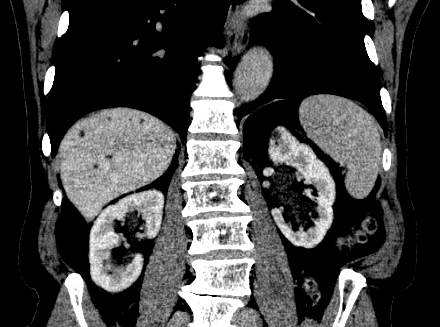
CT of the liver with intravenous contrast, portal venous phase, coronal reconstruction, liver window, W 180 L 120.
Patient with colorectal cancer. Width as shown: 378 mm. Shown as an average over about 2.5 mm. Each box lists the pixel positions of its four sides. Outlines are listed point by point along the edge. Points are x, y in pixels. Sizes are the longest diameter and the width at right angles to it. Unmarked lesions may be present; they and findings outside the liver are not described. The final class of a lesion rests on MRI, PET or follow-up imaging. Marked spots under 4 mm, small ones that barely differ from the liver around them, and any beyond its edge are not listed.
This plane shows at least five marked liver lesions. (1) 8 mm hypoattenuating focal lesion in the right lobe, outline (80, 128) (83, 128) (85, 131) (83, 136) (80, 136) (78, 133) (78, 130). (2) 6 x 4 mm hypoattenuating lesion in the right liver lobe, outline (105, 155) (111, 155) (110, 157) (111, 158) (107, 158). (3) 6 x 4 mm hypoattenuating focal lesion in the right liver lobe, outline (108, 116) (110, 116) (110, 119) (113, 120) (107, 120). (4) Hypoattenuating lesion, 5 mm, in the right hepatic lobe, within left=139, top=118, right=144, bottom=121. (5) Hypoattenuating lesion, 6 x 3 mm, in the right hepatic lobe, within left=93, top=164, right=98, bottom=168. They are under 1 cm, too small to characterize on CT. All of them were classed as benign on MRI, PET or follow-up.